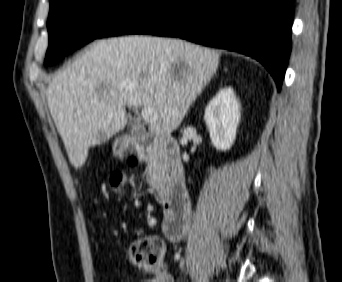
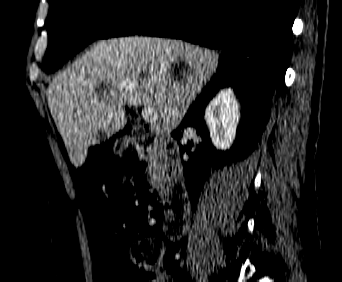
Liver CT with intravenous contrast, portal venous phase, sagittal reconstruction, soft-tissue window, then liver window.
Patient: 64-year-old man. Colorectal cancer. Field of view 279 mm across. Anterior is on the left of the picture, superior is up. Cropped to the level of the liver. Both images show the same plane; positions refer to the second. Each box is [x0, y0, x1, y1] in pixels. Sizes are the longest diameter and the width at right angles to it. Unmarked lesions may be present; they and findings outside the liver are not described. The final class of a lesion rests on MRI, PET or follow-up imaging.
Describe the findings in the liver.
Four marked liver lesions are seen on this plane.
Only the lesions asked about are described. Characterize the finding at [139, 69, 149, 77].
Hypoattenuating lesion in the liver, about 10 by 8 mm. It was classed as benign on MRI, PET or follow-up.
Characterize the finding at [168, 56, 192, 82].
Hypoattenuating lesion in the liver, about 22 by 20 mm. It measures about 50 HU relative to about 100 HU in the background liver. It proved to be benign.
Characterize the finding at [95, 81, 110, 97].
Hypoattenuating lesion in the liver, about 13 by 12 mm. It has about 40 HU lower attenuation than the background liver (60 versus 100 HU). It proved benign.